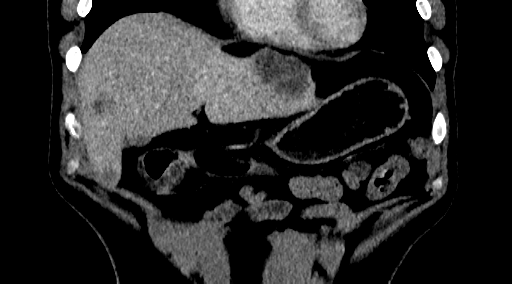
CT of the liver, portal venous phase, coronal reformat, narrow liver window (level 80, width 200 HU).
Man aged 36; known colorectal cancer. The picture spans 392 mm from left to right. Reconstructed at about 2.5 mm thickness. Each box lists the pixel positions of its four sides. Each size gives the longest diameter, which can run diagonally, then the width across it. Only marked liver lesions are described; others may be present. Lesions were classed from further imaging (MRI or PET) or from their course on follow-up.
- Findings: Four focal liver lesions are marked on this plane. (1) 49 x 34 mm ovoid hypoattenuating lesion in the left hepatic lobe, subcapsular, with the plane passing through its anterior margin, within left=256, top=49, right=308, bottom=96. (2) Oval hypoattenuating lesion, 15 x 11 mm, in the right liver lobe, within left=92, top=97, right=111, bottom=112. (3) Hypoattenuating lesion, 13 x 10 mm, in the right liver lobe, with the plane passing through its anterior margin, within left=100, top=169, right=116, bottom=181. (4) Hypoattenuating lesion, 10 x 8 mm, in the right liver lobe, subcapsular, with the plane passing through its posterior margin, within left=134, top=135, right=146, bottom=143.
- Appearance: Lesion 1 has about 50 HU lower attenuation than the background liver (35 versus 85 HU).
- Impression: Four liver lesions in both lobes, the largest 49 mm on this plane. All are hypoattenuating to the liver.
- Outcome: All of them proved malignant.